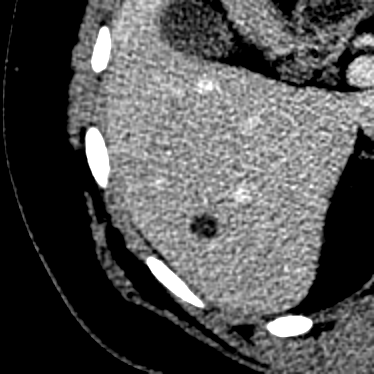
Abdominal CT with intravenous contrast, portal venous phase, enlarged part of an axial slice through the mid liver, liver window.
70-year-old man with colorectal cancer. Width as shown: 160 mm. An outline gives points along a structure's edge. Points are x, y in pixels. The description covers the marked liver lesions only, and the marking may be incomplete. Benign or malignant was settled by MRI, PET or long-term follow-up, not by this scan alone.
{"findings": "There is a markedly hypoattenuating lesion in the right liver lobe, posteriorly, measuring about 15 x 12 mm.", "appearance": "It has about 65 HU lower attenuation than the background liver (5 versus 70 HU). It is well defined.", "position": "(204, 210) (219, 220) (221, 237) (211, 241) (207, 239) (196, 241) (196, 236) (186, 229) (190, 223) (188, 218) (201, 216).", "impression": "Markedly hypoattenuating lesion in the right liver lobe, 15 mm on this slice.", "outcome": "It proved benign."}